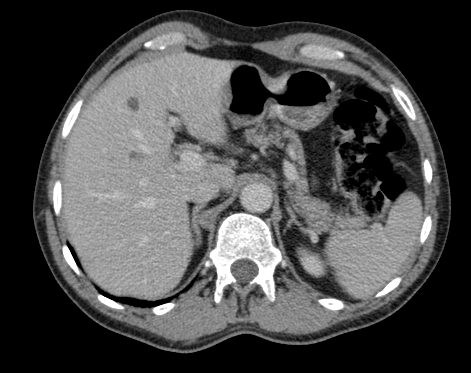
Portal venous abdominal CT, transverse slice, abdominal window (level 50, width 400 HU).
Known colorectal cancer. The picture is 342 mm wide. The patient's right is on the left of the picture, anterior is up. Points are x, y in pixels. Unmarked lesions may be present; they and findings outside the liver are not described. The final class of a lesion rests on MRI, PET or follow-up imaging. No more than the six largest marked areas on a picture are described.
Description: Two marked liver lesions are seen on this slice. (1) 12 x 10 mm rounded hypoattenuating focal lesion in the right hepatic lobe, anteriorly, at (133, 103). (2) 12 x 8 mm hypoattenuating lesion in the right liver lobe, about 60 HU, at (138, 156). Lesion 1 measures about 20 HU relative to about 105 HU in the background liver. It is well defined.
IMPRESSION: Two liver lesions in the right lobe, the larger 12 mm on this slice.
Final classification: Both proved benign.